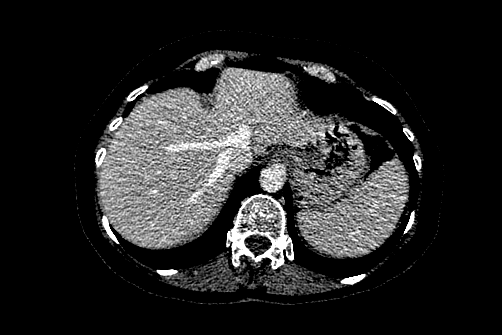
Liver CT, portal venous phase, 5 axial slices from superior to inferior, liver window, W 160 L 90.
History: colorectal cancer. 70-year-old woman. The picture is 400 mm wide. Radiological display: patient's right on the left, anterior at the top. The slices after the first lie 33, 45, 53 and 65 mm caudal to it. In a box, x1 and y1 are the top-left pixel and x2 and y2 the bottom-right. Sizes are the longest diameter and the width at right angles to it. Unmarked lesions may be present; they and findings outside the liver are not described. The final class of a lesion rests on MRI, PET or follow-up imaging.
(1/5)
No focal lesion was marked in the liver shown. The liver measures about 105 HU.
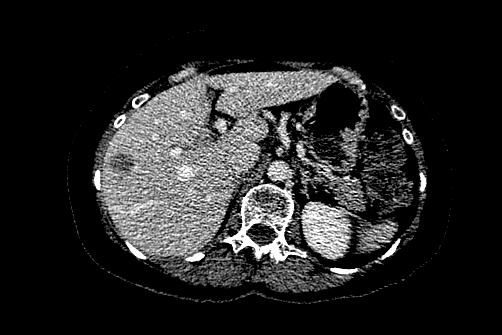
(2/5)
An ovoid hypoattenuating lesion is seen in the right lobe; it measures about 21 x 16 mm on this slice. This is a slice through the superior margin of the lesion. Its attenuation is about 65 HU; the background liver is about 105 HU. Location on the image: x1=109 y1=153 x2=133 y2=172.
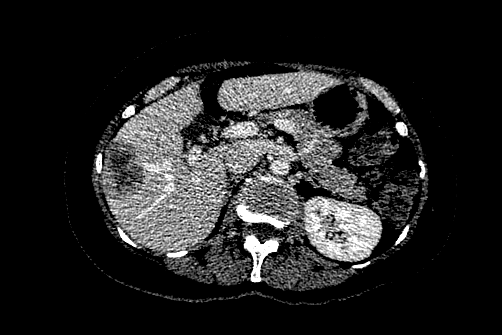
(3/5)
Ovoid heterogeneous mass in the right hepatic lobe, about 46 x 35 mm. Its attenuation varies from about 35 to 80 HU, relative to about 105 HU in the background liver. Its attenuation is lowest at the center. Its bounding box is x1=103 y1=140 x2=144 y2=197.
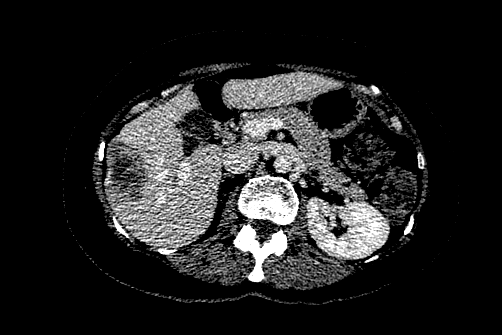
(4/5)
There is an oval heterogeneous mass lesion in the right lobe, measuring about 50 x 36 mm. It measures mostly 30 to 80 HU, relative to about 105 HU in the background liver. Position: x1=106 y1=140 x2=146 y2=199.
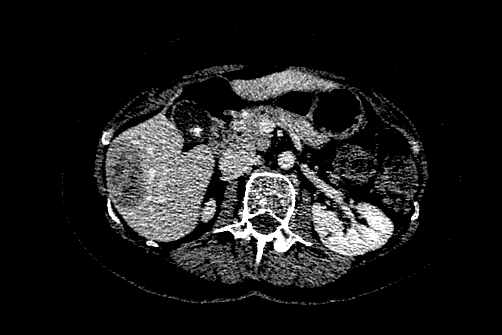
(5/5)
Oval hypoattenuating lesion in the right hepatic lobe, about 54 x 34 mm. It measures about 75 HU relative to about 110 HU in the background liver. It lies within x1=107 y1=140 x2=146 y2=206.
IMPRESSION: One marked liver lesion is seen on these slices in the right lobe. Over all its slices, it spans 38 mm transverse, 54 mm anteroposterior and 49 mm craniocaudal, volume about 41 mL.
Outcome: It proved malignant.